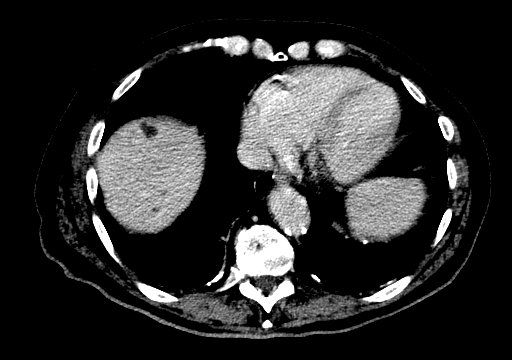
CT of the liver with intravenous contrast, portal venous phase, series of 6 axial images, cranial to caudal, liver window, W 150 L 70.
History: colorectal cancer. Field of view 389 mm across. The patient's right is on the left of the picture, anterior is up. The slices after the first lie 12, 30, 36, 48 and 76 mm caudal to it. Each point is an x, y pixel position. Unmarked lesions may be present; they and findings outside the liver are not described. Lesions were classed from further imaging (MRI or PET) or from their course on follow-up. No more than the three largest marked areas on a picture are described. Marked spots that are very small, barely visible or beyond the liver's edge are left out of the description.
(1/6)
At least two marked liver lesions are seen on this slice. (1) Hypoattenuating focal lesion, 16 by 11 mm, in the right hepatic lobe, near the hepatic dome, subcapsular, at (149, 130). (2) Hypoattenuating lesion, 6 by 3 mm, in the right hepatic lobe, near the dome, at (154, 209). Lesion 2 is too small to characterize on this CT alone. Lesion 1's attenuation is about 20 HU; the background liver is about 90 HU.
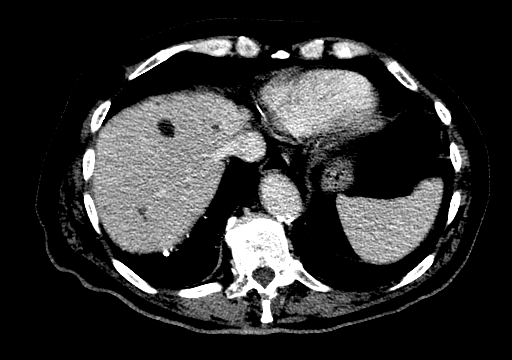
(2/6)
This slice shows at least three marked liver lesions. (1) 18 by 13 mm ovoid markedly hypoattenuating lesion in the right lobe, at (165, 126). (2) Hypoattenuating lesion, 16 by 8 mm, in the right hepatic lobe, posteriorly, at (141, 211). (3) Hypoattenuating lesion, 7 mm, in the liver, at (216, 128). Lesion 3 is under 1 cm, too small to characterize on CT. Lesion 1's attenuation is about 5 HU; the background liver is about 90 HU. Its margin is well defined.
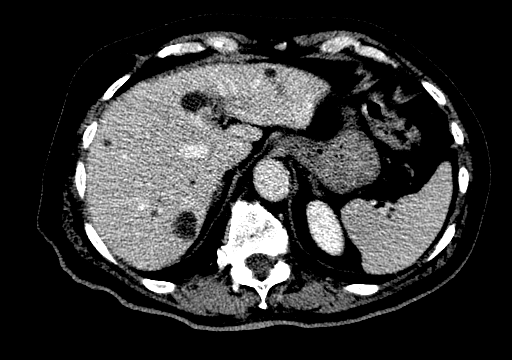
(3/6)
This slice shows six marked liver lesions. (1) 23 by 19 mm round markedly hypoattenuating lesion in the right lobe, posteriorly, at (185, 226). (2) Ovoid markedly hypoattenuating focal lesion, 21 by 15 mm, in the liver, at (194, 102). (3) 11 by 8 mm markedly hypoattenuating focal lesion in the left hepatic lobe, at (271, 73). Lesion 1 measures about 15 HU relative to about 90 HU in the background liver. It is well defined.
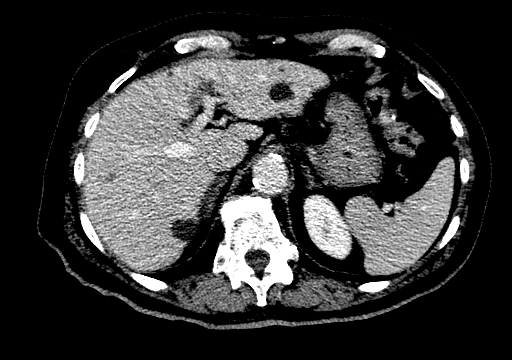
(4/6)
This slice shows six marked liver lesions. (1) Markedly hypoattenuating lesion, 20 by 16 mm, in the left lobe, at (281, 93). (2) 15 by 12 mm rounded markedly hypoattenuating lesion in the right hepatic lobe, posteriorly, at (181, 228). (3) Hypoattenuating focal lesion, 8 mm, in the right hepatic lobe, with the slice passing through its superior margin, at (110, 176). Lesion 1's attenuation is about 5 HU; the background liver is about 90 HU. Its margin is well defined.
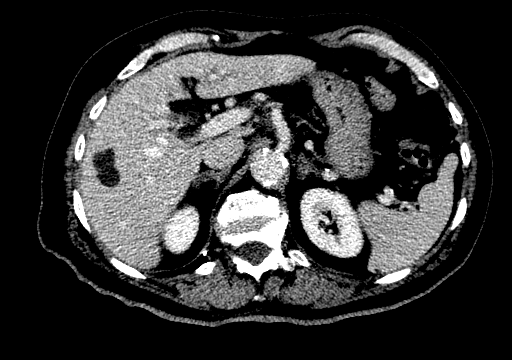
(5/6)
This slice shows a markedly hypoattenuating focal lesion of about 30 by 23 mm in the right lobe. It has about 85 HU lower attenuation than the background liver (10 versus 95 HU). Its margin is well defined.
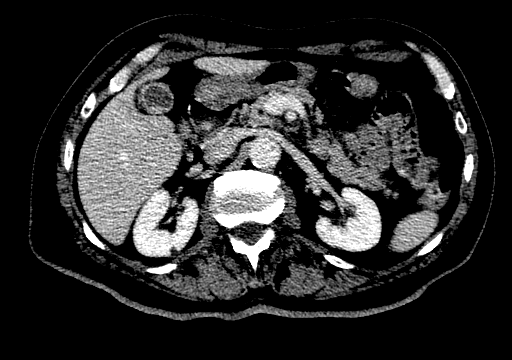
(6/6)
This slice shows a hypoattenuating focal lesion of about 7 by 5 mm in the right lobe. It is too small to characterize on this CT alone. Location on the image: (165, 136).
Impression: More than 15 liver lesions are marked in the scan in both lobes. Over all its slices, the largest spans 22 mm transverse, 29 mm anteroposterior and 28 mm craniocaudal, volume about 7.3 mL.
Outcome: All of them were benign.